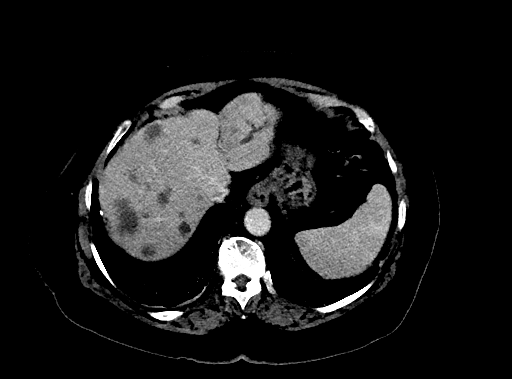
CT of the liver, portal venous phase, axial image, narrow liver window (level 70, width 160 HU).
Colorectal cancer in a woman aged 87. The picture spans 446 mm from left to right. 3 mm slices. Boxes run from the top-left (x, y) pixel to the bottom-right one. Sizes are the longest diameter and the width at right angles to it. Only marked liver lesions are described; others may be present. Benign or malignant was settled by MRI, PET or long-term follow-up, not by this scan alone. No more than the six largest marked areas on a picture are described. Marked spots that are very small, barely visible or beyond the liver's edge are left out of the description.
{"findings": "At least seven marked liver lesions are seen on this slice. (1) Hypoattenuating lesion, 33 by 23 mm, in the right lobe, within (117, 200) to (140, 234). (2) Rounded hypoattenuating lesion, 14 by 12 mm, about 30 HU, in the right liver lobe, within (141, 245) to (156, 258). (3) 17 by 10 mm ovoid hypoattenuating focal lesion in the right liver lobe, about 35 HU, within (158, 188) to (171, 205). (4) 12 by 11 mm round markedly hypoattenuating lesion in the right lobe, about 15 HU, within (179, 223) to (191, 236). (5) 14 by 10 mm ovoid hypoattenuating lesion in the liver, about 40 HU, within (148, 125) to (160, 139). (6) Hypoattenuating lesion, 9 by 7 mm, in the right hepatic lobe, within (141, 212) to (150, 218). Lesion 6 is too small to characterize.", "appearance": "Lesion 1 has about 45 HU lower attenuation than the background liver (30 versus 75 HU).", "impression": "Multiple liver lesions, up to 33 mm here. All are hypoattenuating to the liver.", "outcome": "All of them were malignant."}